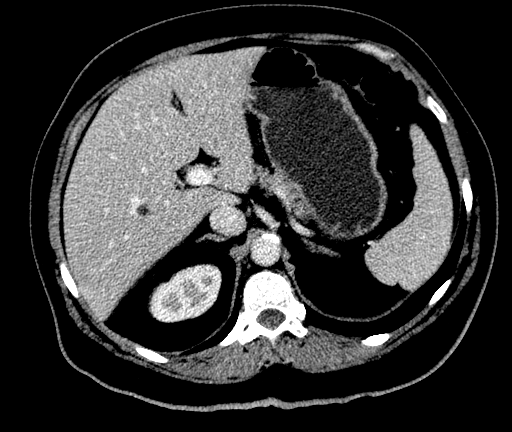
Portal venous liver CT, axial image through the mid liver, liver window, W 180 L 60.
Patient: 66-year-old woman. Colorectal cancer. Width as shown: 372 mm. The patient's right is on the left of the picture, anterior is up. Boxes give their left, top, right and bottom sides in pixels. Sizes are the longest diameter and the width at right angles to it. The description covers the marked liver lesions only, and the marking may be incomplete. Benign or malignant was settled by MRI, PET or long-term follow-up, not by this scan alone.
This slice shows a hypoattenuating lesion of about 0.8 cm in the right lobe. This slice passes through the superior margin of the lesion. Its bounding box is left=137, top=207, right=147, bottom=216. It proved benign.